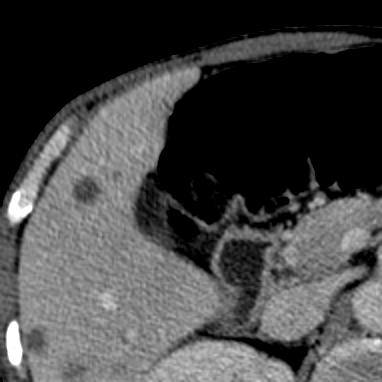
CT of the upper abdomen with intravenous contrast, portal venous phase, zoomed axial slice, liver window, W 200 L 80.
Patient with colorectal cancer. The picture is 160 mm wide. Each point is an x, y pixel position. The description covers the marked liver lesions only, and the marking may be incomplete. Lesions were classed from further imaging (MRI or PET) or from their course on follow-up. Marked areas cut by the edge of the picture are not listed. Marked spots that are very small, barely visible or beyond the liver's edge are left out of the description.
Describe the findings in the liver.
This slice shows at least two marked liver lesions. (1) 11 by 11 mm rounded hypoattenuating focal lesion in the right lobe, at (86, 190). (2) Hypoattenuating lesion, 5 mm, in the right liver lobe, with the slice passing through its inferior margin, at (36, 342).
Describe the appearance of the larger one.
Lesion 1's attenuation is about 35 HU; the background liver is about 90 HU.
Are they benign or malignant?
On further imaging or long-term follow-up, both proved malignant.